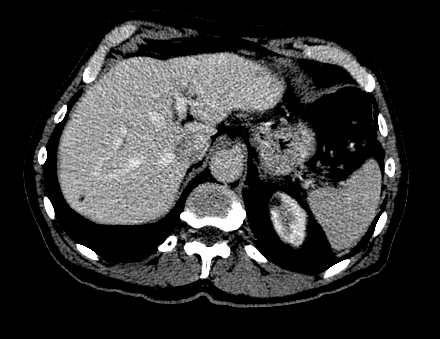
Abdominal CT with intravenous contrast, portal venous phase, axial slice, liver window, W 180 L 120.
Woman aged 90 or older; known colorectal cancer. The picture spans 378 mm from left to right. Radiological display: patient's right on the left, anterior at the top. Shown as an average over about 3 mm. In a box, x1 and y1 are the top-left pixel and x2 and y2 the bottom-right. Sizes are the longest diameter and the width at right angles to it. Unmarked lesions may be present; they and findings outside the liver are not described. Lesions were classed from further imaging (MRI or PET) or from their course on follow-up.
This slice shows a hypoattenuating lesion of about 0.6 cm in the right lobe. It is too small to characterize on this CT alone. Location on the image: x1=79 y1=195 x2=84 y2=201. MRI, PET or follow-up imaging showed it to be benign.